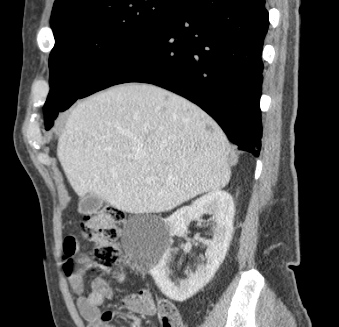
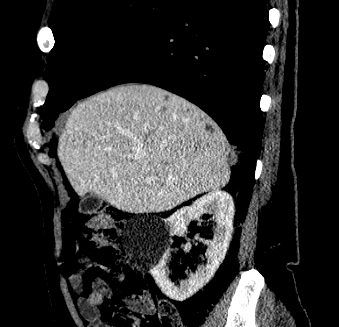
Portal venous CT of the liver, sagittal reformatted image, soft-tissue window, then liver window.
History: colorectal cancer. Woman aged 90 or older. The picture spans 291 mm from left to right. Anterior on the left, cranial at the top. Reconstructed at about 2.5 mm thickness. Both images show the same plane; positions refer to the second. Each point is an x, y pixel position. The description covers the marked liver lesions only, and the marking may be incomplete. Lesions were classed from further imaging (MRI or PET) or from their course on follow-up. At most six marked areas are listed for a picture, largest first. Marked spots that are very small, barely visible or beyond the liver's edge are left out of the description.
This plane shows at least three marked liver lesions. (1) Hypoattenuating lesion, 0.9 x 0.7 cm, in the right hepatic lobe, at (210, 126). (2) Hypoattenuating focal lesion, 0.9 x 0.4 cm, in the right hepatic lobe, at (161, 110). (3) Hypoattenuating lesion, 0.6 x 0.4 cm, in the right liver lobe, subcapsular, at (166, 94). Lesion 3 is too small to characterize on this CT alone. On further imaging or long-term follow-up, all of them proved benign.